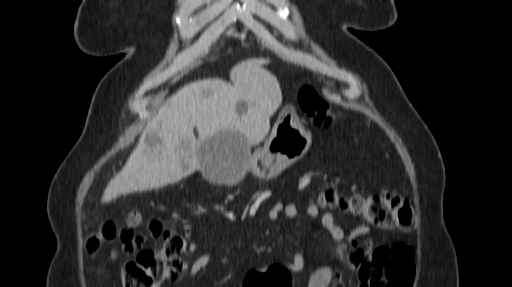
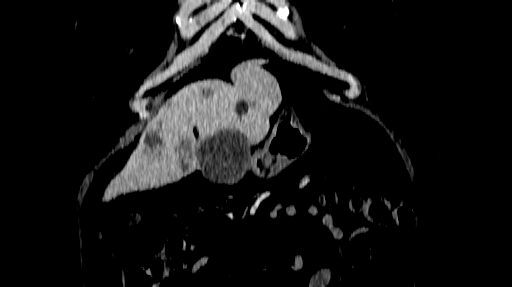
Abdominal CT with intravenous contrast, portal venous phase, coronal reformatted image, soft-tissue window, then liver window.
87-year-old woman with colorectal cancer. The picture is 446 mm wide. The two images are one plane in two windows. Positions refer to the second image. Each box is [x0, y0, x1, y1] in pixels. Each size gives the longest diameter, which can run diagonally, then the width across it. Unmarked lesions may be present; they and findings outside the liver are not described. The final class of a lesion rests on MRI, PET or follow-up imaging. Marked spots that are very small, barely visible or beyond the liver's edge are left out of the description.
At least six marked areas are seen in the liver on this plane. Areas 1 and 6 are parts of one outlined lesion. (1) Hypoattenuating lesion, 5.3 x 4.8 cm, in the left hepatic lobe, extending to the liver capsule, within [196, 131, 253, 185]. (2) Ovoid hypoattenuating focal lesion, 2.3 x 1.7 cm, in the liver, within [144, 129, 163, 151]. (3) 1.6 x 1.4 cm hypoattenuating focal lesion in the liver, within [175, 135, 192, 153]. (4) Markedly hypoattenuating lesion, 1.4 x 1.0 cm, in the left lobe, within [237, 101, 248, 115]. (5) Hypoattenuating focal lesion, 1.1 x 0.8 cm, in the left hepatic lobe, within [201, 87, 212, 95]. (6) 0.9 x 0.7 cm hypoattenuating focal lesion in the liver, within [182, 161, 188, 169]. Area 1 has about 55 HU lower attenuation than the background liver (25 versus 80 HU). Areas 1, 2, 3, 5 and 6 were malignant; area 4 was benign.